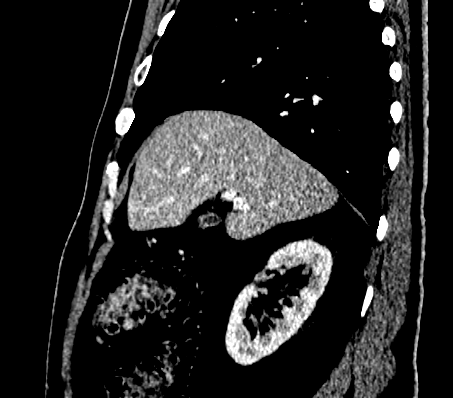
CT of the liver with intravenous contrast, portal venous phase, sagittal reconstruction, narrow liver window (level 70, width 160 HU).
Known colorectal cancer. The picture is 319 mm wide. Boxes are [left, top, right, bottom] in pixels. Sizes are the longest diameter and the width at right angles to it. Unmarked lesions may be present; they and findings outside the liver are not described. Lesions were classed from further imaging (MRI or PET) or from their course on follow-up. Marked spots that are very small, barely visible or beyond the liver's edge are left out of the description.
- Findings: No liver lesion is outlined on this plane.